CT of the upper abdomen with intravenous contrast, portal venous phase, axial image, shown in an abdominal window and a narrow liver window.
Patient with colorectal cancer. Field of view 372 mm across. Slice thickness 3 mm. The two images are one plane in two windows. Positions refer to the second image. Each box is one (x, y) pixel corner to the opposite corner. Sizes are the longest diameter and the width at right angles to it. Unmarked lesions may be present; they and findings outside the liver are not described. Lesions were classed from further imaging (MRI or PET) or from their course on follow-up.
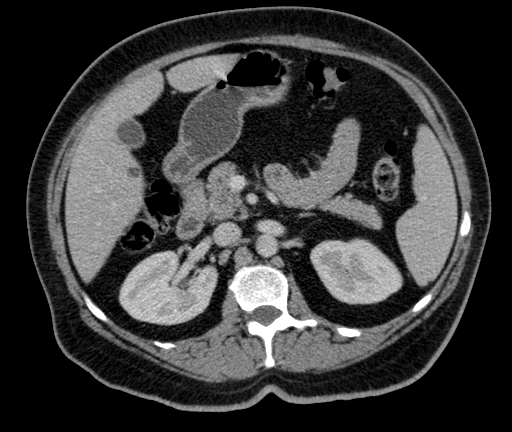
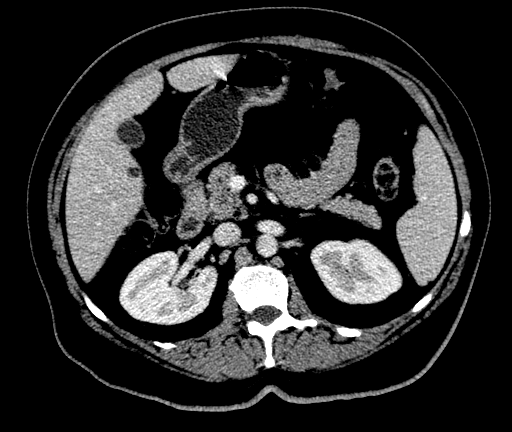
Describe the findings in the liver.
There is a hypoattenuating focal lesion in the right hepatic lobe, subcapsular, measuring about 0.9 cm.
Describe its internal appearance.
It is too small to characterize.
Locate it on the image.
Location on the image: (128, 164) to (141, 176).
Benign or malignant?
MRI, PET or follow-up imaging showed it to be benign.